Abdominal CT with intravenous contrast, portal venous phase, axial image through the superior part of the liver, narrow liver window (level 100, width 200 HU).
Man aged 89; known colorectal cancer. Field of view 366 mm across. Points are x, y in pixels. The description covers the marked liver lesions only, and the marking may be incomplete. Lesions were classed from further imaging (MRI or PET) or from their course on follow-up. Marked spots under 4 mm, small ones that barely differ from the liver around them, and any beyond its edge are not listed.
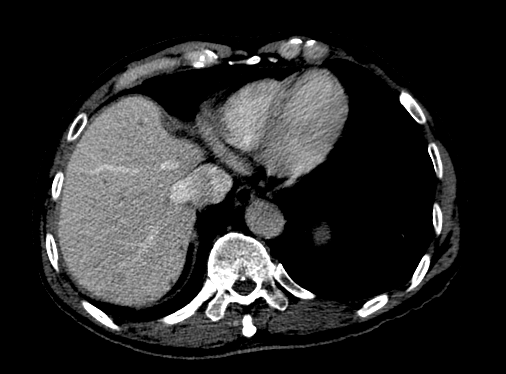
There is a hypoattenuating lesion in the right lobe, posteriorly, subcapsular, measuring about 0.6 x 0.3 cm. It is too small to characterize. It lies at (171, 281). On further imaging or long-term follow-up, it proved benign.